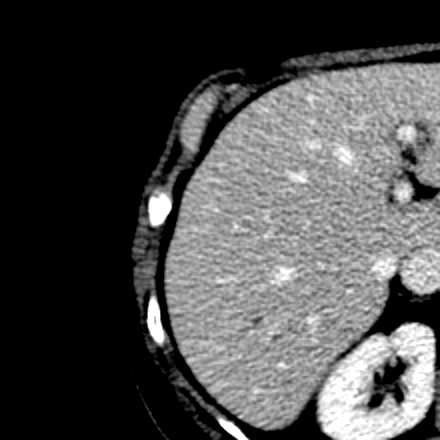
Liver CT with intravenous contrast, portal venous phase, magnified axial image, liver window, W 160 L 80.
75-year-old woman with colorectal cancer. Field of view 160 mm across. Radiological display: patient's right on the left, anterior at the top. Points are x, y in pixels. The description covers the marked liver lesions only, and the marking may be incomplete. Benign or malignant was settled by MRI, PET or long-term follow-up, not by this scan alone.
Liver: Hypoattenuating lesion in the right liver lobe, about 6 x 3 mm. It is under 1 cm, too small to characterize on CT. It lies at (255, 321).
Impression: Hypoattenuating lesion in the right liver lobe, 6 mm on this slice.
Outcome: It was classed as benign on MRI, PET or follow-up.